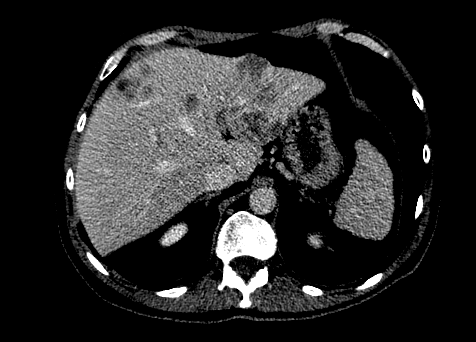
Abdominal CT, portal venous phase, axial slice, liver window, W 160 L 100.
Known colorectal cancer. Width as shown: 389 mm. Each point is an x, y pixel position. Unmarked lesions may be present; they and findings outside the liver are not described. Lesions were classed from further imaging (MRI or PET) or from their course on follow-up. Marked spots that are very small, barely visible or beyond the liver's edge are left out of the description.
Findings: At least six marked liver lesions are seen on this slice. (1) Ovoid heterogeneous lesion, 3.7 x 2.8 cm, in the left hepatic lobe, at (253, 128). (2) Heterogeneous mass, 4.2 x 2.6 cm, mostly 60 to 85 HU, in the left hepatic lobe, subcapsular, at (252, 67). (3) 1.8 x 1.8 cm heterogeneous lesion in the right hepatic lobe, mostly 35 to 80 HU, at (125, 87). (4) 1.4 x 1.1 cm hypoattenuating focal lesion in the liver, about 70 HU, at (191, 103). (5) Hypoattenuating lesion, 1.0 x 0.8 cm, about 80 HU, in the liver, at (148, 90). (6) Hypoattenuating focal lesion, 0.7 cm, in the liver, with the slice passing through its superior margin, at (146, 71). Lesion 1's attenuation varies from about 55 to 85 HU, relative to about 95 HU in the background liver.
Summary: Multiple liver lesions in both lobes, up to 4.2 cm here.
Outcome: MRI, PET or follow-up imaging showed all of them to be benign.